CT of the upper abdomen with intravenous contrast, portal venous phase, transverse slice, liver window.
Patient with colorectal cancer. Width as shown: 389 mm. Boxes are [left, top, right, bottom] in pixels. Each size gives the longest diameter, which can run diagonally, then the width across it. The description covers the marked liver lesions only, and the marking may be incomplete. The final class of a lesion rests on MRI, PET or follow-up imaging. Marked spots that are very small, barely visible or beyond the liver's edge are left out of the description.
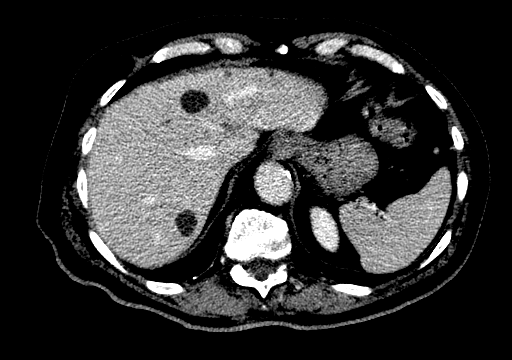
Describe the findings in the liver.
At least four marked liver lesions are seen on this slice. (1) Markedly hypoattenuating lesion, 2.2 x 1.8 cm, in the liver, within [180, 90, 209, 114]. (2) Markedly hypoattenuating lesion, 2.0 x 1.6 cm, about 15 HU, in the right hepatic lobe, posteriorly, within [175, 210, 197, 236]. (3) 0.6 cm hypoattenuating lesion in the left lobe, within [224, 71, 231, 77]. (4) 0.5 cm hypoattenuating focal lesion in the left liver lobe, with the slice passing through its superior margin, within [269, 70, 273, 76]. Lesion 3 is under 1 cm, too small to characterize on CT.
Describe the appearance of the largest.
Lesion 1 has about 90 HU lower attenuation than the background liver (5 versus 95 HU). Its margin is well defined.
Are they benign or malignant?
All of them were benign.